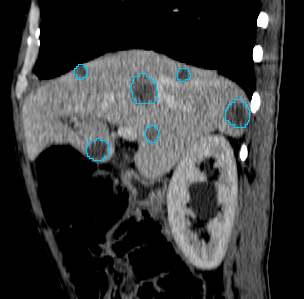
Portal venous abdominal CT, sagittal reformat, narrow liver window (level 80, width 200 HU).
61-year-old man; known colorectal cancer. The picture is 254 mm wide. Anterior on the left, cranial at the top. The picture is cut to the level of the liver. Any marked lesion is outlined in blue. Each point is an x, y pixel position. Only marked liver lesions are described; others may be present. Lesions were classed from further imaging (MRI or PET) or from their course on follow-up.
Findings: Six focal liver lesions are marked on this plane. (1) Hypoattenuating lesion, 27 by 22 mm, in the right lobe, at (144, 90). (2) 22 by 19 mm rounded hypoattenuating lesion in the right lobe, about 35 HU, at (237, 113). (3) 19 by 17 mm round hypoattenuating focal lesion in the liver, about 35 HU, at (98, 149). (4) Hypoattenuating lesion, 12 by 10 mm, about 40 HU, in the liver, subcapsular, at (81, 71). (5) Hypoattenuating focal lesion, 11 by 10 mm, about 35 HU, in the right hepatic lobe, at (183, 74). (6) Hypoattenuating lesion, 11 by 8 mm, about 55 HU, in the right hepatic lobe, at (151, 133). Lesion 1 has about 40 HU lower attenuation than the background liver (50 versus 90 HU).
Summary: Multiple liver lesions, up to 27 mm here. All are hypoattenuating to the liver.
Outcome: MRI, PET or follow-up imaging showed all of them to be malignant.